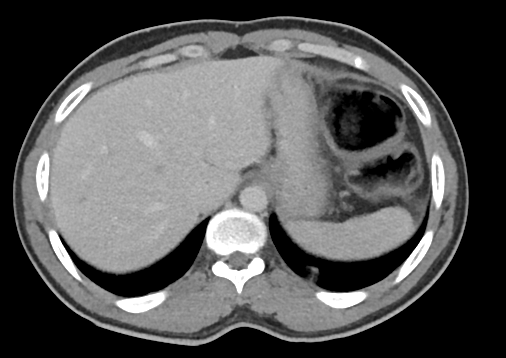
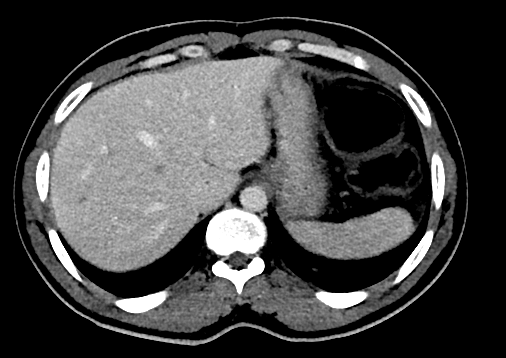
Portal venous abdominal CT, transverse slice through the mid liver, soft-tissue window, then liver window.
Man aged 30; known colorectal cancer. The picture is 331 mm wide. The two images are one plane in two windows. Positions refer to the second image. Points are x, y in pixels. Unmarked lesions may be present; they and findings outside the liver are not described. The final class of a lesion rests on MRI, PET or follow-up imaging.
FINDINGS: There is a hypoattenuating lesion in the right hepatic lobe, measuring about 7 mm. It is under 1 cm, too small to characterize on CT. Location on the image: (159, 168).
IMPRESSION: Hypoattenuating lesion of 7 mm in the right hepatic lobe.
Outcome: On further imaging or long-term follow-up, it proved benign.